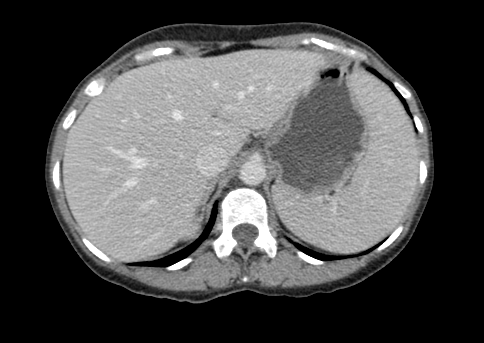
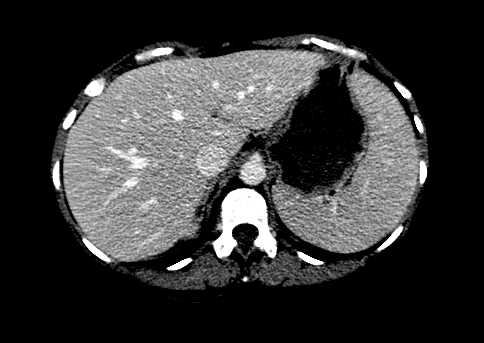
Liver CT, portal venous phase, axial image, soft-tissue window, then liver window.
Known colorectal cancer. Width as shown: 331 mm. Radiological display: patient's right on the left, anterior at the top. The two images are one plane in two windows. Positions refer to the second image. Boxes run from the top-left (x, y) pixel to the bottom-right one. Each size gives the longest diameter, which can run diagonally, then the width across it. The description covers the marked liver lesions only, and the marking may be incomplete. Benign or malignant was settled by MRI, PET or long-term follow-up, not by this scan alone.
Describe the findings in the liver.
No focal liver lesion is marked on this slice. Liver attenuation is about 115 HU.